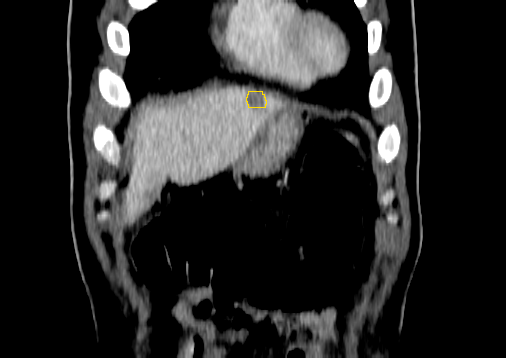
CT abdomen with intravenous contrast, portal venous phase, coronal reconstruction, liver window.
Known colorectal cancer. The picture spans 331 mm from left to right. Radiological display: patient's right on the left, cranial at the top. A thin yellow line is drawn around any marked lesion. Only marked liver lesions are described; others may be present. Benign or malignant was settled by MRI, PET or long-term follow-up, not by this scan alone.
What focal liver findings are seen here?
There is a rounded hypoattenuating lesion in the left lobe, measuring about 1.3 x 1.1 cm.
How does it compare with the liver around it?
It measures about 70 HU relative to about 110 HU in the background liver.
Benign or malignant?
MRI, PET or follow-up imaging showed it to be benign.